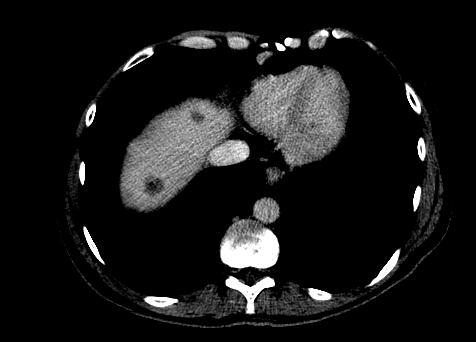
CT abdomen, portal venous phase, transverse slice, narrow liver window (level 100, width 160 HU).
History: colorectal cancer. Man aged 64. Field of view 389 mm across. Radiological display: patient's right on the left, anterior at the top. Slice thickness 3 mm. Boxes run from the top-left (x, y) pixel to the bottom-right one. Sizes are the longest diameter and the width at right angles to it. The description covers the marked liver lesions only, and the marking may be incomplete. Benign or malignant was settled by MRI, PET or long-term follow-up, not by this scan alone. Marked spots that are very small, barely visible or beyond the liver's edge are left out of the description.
At least two marked liver lesions are seen on this slice. (1) 1.6 x 1.5 cm rounded hypoattenuating focal lesion in the right lobe, within (144, 177) to (162, 195). (2) Hypoattenuating focal lesion, 0.9 cm, in the liver, within (193, 112) to (203, 121). Lesion 2 is under 1 cm, too small to characterize on CT. Lesion 1 has about 55 HU lower attenuation than the background liver (50 versus 105 HU). On further imaging or long-term follow-up, both proved benign.